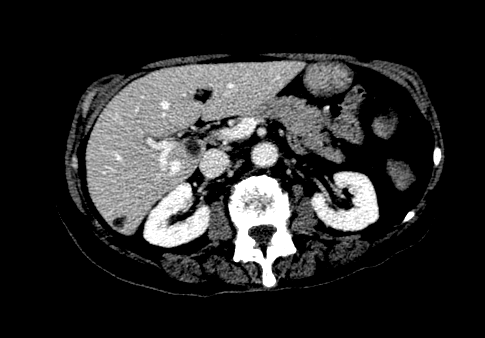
Abdominal CT, portal venous phase, three planes through one lesion, narrow liver window (level 80, width 160 HU).
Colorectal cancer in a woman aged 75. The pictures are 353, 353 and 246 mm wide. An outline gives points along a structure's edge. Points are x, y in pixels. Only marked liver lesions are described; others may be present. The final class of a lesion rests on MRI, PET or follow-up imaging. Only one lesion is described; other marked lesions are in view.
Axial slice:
An oval hypoattenuating focal lesion is seen in the right liver lobe, posteriorly, subcapsular; it measures about 1.3 x 0.9 cm on this slice. Its attenuation is about 25 HU; the background liver is about 100 HU. It is well defined. Outline: (122, 215) (127, 216) (127, 221) (125, 222) (124, 226) (122, 228) (114, 227) (112, 224) (113, 220).
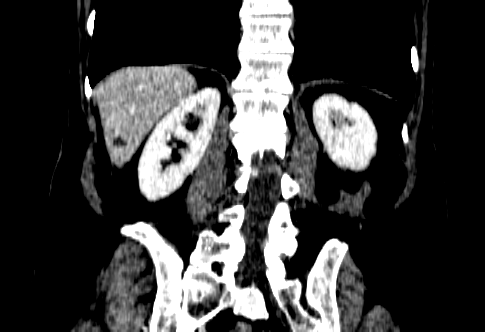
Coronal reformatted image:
1.2 x 0.7 cm. Outline: (114, 137) (125, 137) (125, 139) (127, 140) (127, 145) (114, 145).
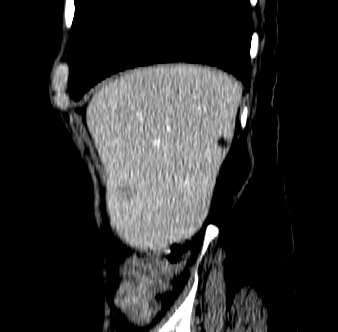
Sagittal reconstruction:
0.9 x 0.7 cm. Its edge follows (218, 137) (227, 137) (228, 145) (218, 145).
Summary: Across all its slices, the lesion extends 1.2 cm transverse, 1.0 cm anteroposterior and 0.6 cm craniocaudal, with a volume of about 0.44 mL.
Outcome: It was classed as benign on MRI, PET or follow-up.